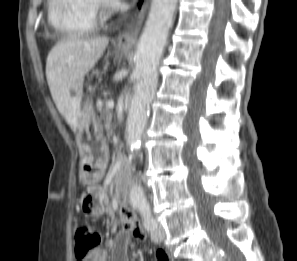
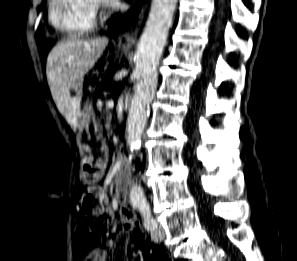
Portal venous CT of the liver, sagittal reformatted image, soft-tissue window, then liver window.
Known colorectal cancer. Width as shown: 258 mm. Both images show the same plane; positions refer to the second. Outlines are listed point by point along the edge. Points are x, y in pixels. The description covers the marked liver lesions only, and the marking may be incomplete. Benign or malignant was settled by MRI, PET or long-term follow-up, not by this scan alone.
Description: A hypoattenuating lesion is seen in the left liver lobe; it measures about 0.9 x 0.7 cm on this plane. Its edge follows 69,88 76,88 75,90 76,96 70,96.
Conclusion: Hypoattenuating lesion of 0.9 cm in the left liver lobe.
Final classification: It proved benign.